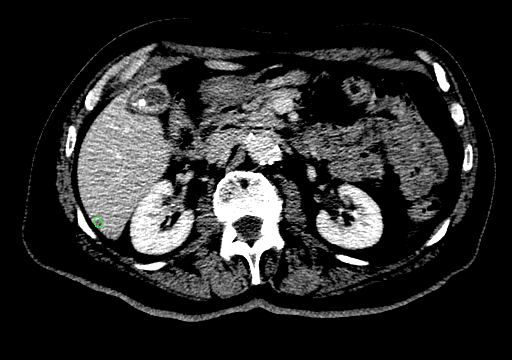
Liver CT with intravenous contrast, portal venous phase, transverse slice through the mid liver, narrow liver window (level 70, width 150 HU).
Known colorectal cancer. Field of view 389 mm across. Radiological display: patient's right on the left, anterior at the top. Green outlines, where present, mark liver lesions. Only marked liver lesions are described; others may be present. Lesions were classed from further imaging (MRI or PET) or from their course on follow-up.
Liver: This slice shows a hypoattenuating lesion of about 6 by 3 mm in the right hepatic lobe, posteriorly. It is too small to characterize on this CT alone.
Summary: Hypoattenuating lesion in the right hepatic lobe, up to 6 mm here.
Outcome: On further imaging or long-term follow-up, it proved benign.